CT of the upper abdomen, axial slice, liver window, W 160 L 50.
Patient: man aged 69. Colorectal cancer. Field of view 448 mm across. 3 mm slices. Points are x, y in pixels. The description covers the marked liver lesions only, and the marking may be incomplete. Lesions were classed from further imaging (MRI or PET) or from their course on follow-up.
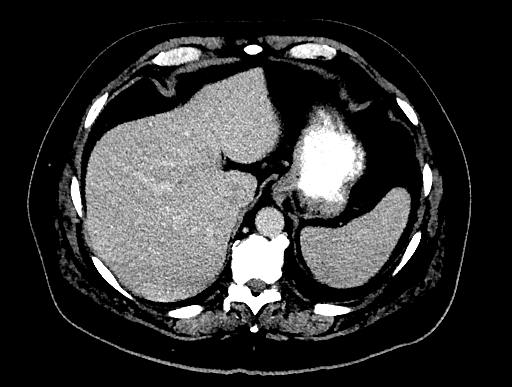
FINDINGS: No liver lesion was outlined on this slice.